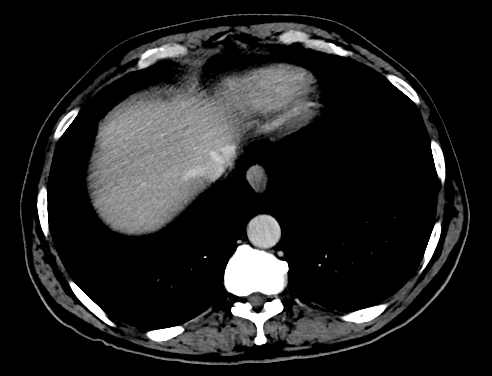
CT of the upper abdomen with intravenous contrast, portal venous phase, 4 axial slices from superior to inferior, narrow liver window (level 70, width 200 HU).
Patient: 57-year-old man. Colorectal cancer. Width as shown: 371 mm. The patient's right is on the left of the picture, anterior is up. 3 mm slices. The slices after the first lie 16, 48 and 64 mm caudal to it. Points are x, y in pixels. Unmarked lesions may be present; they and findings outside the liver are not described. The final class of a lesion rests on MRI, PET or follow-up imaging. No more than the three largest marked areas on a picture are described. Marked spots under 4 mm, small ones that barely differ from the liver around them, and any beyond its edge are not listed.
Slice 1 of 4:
No focal liver lesion is marked on this slice.
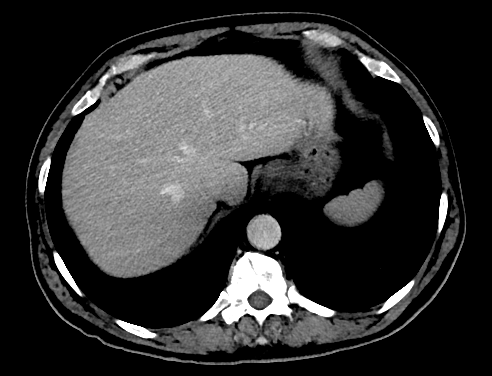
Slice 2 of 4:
No focal lesion was marked in the liver shown.
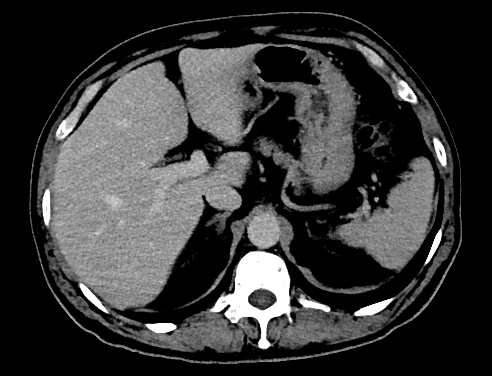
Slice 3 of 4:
No focal liver lesion is marked on this slice.
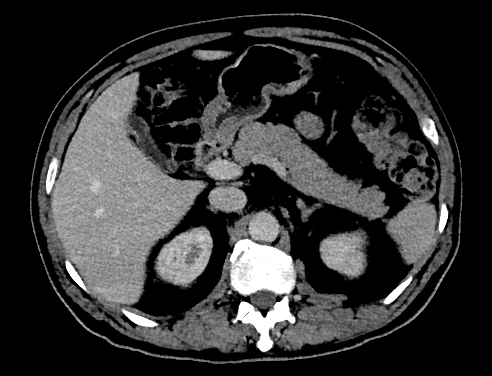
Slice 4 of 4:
No focal lesion was marked in the liver shown.
Conclusion: No focal liver lesion, benign or malignant, was marked in this scan.